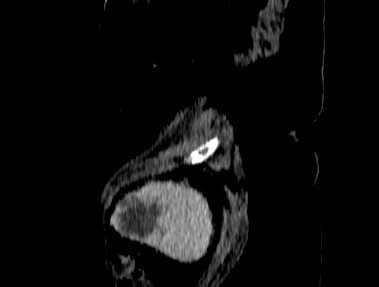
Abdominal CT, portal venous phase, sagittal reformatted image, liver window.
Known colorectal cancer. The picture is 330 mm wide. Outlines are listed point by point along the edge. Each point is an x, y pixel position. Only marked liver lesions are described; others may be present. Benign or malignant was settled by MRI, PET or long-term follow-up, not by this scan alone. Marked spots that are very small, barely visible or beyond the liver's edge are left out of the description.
Description: A heterogeneous mass is seen in the right lobe, subcapsular; it measures about 4.7 x 4.6 cm on this plane. Most of it measures between 20 and 45 HU, relative to about 75 HU in the background liver. Its edge follows 129,195 140,195 140,199 146,204 152,204 153,202 161,204 161,210 157,218 157,229 149,235 153,245 145,245 144,242 135,240 131,235 120,235 119,227 114,221 114,217 121,210 118,200.
IMPRESSION: Heterogeneous mass in the right lobe, up to 4.7 cm here.
Final class: It proved malignant.